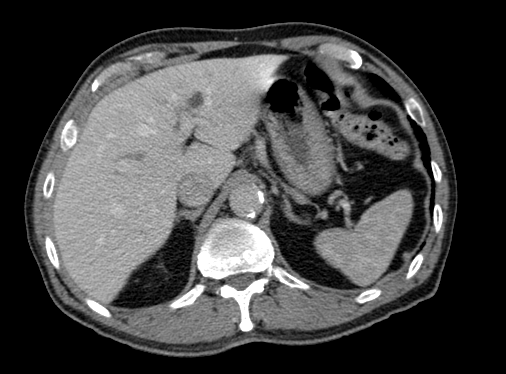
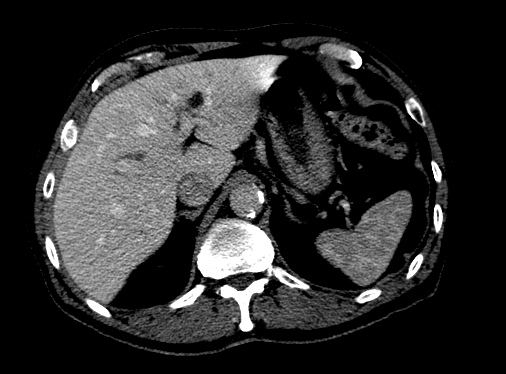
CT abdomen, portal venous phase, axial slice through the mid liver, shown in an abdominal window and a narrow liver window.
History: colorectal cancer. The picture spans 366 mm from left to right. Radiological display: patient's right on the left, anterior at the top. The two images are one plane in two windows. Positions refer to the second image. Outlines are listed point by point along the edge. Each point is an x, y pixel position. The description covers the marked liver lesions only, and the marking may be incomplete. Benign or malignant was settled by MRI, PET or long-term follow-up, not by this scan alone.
This slice shows a round hypoattenuating lesion of about 15 x 12 mm in the left hepatic lobe. Its attenuation is about 20 HU; the background liver is about 110 HU. Its margin is well defined. Outline: (195, 93) (200, 93) (202, 95) (204, 104) (197, 110) (189, 110) (185, 103) (186, 99) (189, 95). It proved benign.